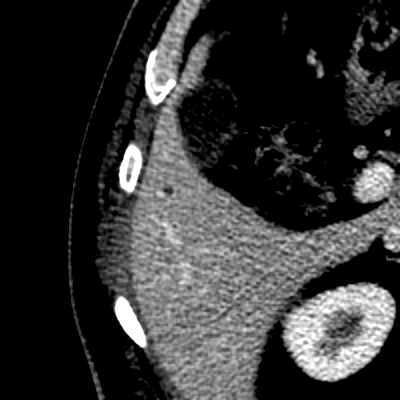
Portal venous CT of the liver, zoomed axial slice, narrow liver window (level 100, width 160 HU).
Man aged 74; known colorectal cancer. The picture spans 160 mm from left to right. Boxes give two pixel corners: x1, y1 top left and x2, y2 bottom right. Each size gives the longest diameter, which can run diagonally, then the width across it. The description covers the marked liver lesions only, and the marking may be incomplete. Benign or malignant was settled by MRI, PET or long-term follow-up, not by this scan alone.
{"findings": "A hypoattenuating focal lesion is seen in the right hepatic lobe; it measures about 6 x 4 mm on this slice.", "appearance": "It is under 1 cm, too small to characterize on CT.", "position": "x1=160 y1=186 x2=173 y2=197.", "impression": "Hypoattenuating focal lesion of 6 mm in the right hepatic lobe.", "outcome": "MRI, PET or follow-up imaging showed it to be benign."}